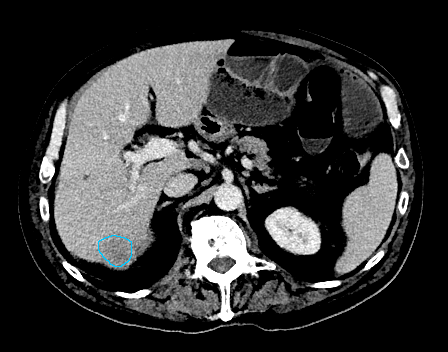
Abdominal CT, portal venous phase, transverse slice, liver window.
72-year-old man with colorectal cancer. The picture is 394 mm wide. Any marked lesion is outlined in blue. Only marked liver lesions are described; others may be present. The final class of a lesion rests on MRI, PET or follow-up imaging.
A mildly hypoattenuating lesion is seen in the right liver lobe, posteriorly; it measures about 30 x 25 mm on this slice. This is a slice through the inferior margin of the lesion. It has about 15 HU lower attenuation than the background liver (55 versus 70 HU). It proved to be malignant.